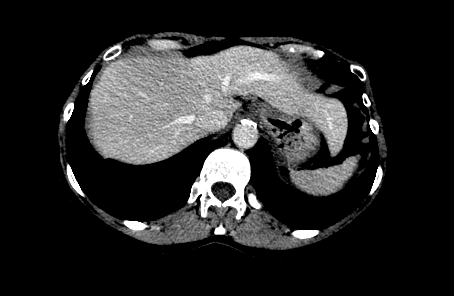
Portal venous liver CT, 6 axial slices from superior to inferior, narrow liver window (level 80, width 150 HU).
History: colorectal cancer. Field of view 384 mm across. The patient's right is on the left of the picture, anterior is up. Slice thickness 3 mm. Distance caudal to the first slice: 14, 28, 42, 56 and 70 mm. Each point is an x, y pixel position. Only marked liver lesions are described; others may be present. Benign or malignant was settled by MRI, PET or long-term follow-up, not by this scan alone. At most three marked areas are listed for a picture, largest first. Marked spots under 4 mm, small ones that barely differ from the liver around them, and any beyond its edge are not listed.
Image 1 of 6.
No focal liver lesion is marked on this slice. Liver attenuation is about 100 HU.
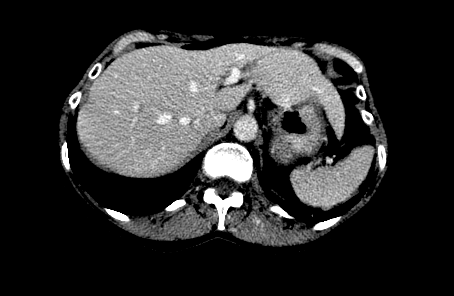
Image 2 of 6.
No liver lesion was outlined on this slice. The liver measures about 100 HU.
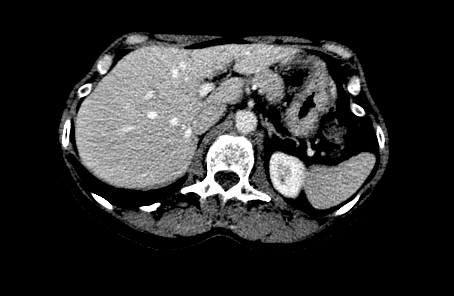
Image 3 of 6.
No liver lesion is outlined on this slice. The liver measures about 105 HU.
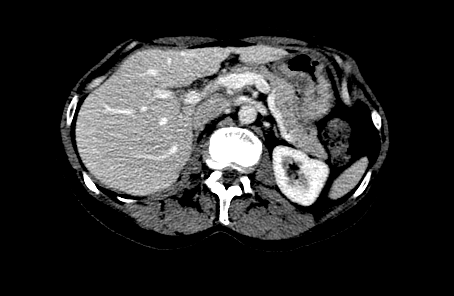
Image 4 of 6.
No focal lesion was marked in the liver shown. The liver measures about 105 HU.
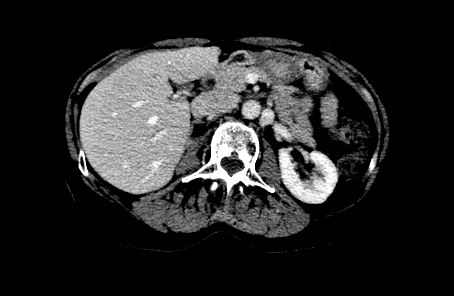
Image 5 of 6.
No focal liver lesion is marked on this slice. Liver attenuation is about 105 HU.
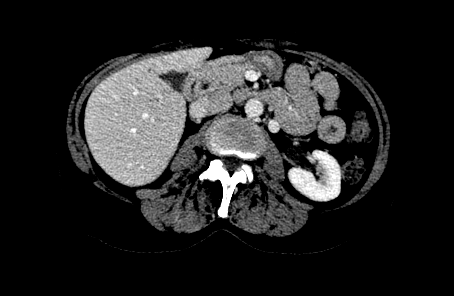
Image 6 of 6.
No liver lesion is outlined on this slice. Liver attenuation is about 105 HU.
Summary: No liver lesion was marked on any slice.